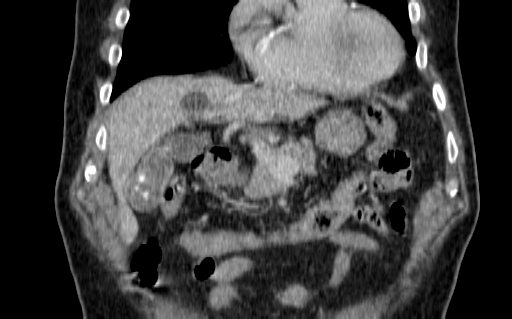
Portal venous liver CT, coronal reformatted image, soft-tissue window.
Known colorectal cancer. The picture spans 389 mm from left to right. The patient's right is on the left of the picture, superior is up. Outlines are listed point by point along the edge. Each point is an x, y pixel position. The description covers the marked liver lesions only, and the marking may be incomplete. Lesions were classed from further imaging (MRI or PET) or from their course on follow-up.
Description: This plane shows two marked liver lesions. (1) Ovoid markedly hypoattenuating lesion, 2.3 x 1.6 cm, in the liver, outline 187,92 205,92 207,99 209,100 209,107 203,107 202,110 198,110 197,112 187,112 186,110 184,110 183,105 179,103 181,95 186,95. (2) Hypoattenuating lesion, 1.5 x 0.7 cm, in the left lobe, subcapsular, with the plane passing through its posterior margin, outline 274,113 291,113 291,120 277,120 277,118 274,117. Lesion 1 measures about 10 HU relative to about 90 HU in the background liver.
Impression: Two liver lesions, the larger 2.3 cm on this plane.
Outcome: MRI, PET or follow-up imaging showed both to be benign.